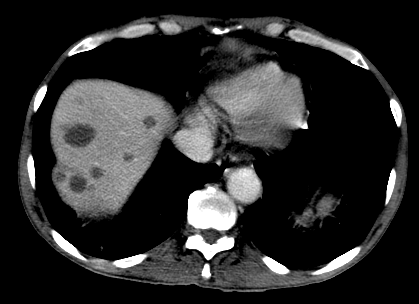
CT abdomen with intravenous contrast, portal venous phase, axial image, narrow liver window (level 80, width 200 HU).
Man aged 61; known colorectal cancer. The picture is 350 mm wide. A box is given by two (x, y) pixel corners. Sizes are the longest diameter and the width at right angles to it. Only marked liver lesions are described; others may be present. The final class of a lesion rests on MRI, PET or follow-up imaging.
{"findings": "Six focal liver lesions are marked on this slice. (1) Hypoattenuating lesion, 29 by 22 mm, in the right liver lobe, within (63, 123)-(96, 148). (2) 15 by 14 mm round hypoattenuating lesion in the right lobe, about 30 HU, within (70, 176)-(85, 193). (3) 10 by 10 mm round hypoattenuating focal lesion in the liver, about 50 HU, within (144, 116)-(155, 128). (4) 10 by 9 mm rounded hypoattenuating lesion in the right hepatic lobe, about 40 HU, within (91, 167)-(102, 178). (5) 9 mm hypoattenuating lesion in the right lobe, within (56, 172)-(65, 181). (6) Hypoattenuating lesion, 8 by 6 mm, in the right lobe, within (124, 154)-(132, 161). Lesions 5 and 6 are too small to characterize.", "appearance": "Lesion 1 has about 60 HU lower attenuation than the background liver (30 versus 90 HU).", "impression": "Six liver lesions, the largest 29 mm on this slice. All are hypoattenuating to the liver.", "outcome": "On further imaging or long-term follow-up, all of them proved malignant."}